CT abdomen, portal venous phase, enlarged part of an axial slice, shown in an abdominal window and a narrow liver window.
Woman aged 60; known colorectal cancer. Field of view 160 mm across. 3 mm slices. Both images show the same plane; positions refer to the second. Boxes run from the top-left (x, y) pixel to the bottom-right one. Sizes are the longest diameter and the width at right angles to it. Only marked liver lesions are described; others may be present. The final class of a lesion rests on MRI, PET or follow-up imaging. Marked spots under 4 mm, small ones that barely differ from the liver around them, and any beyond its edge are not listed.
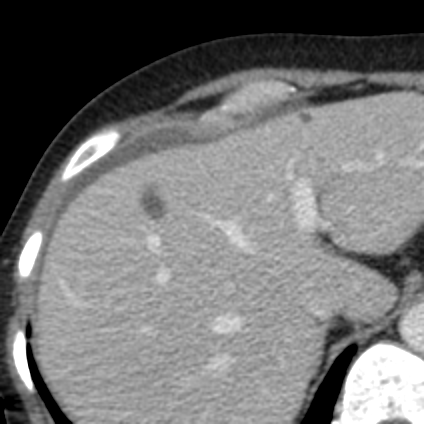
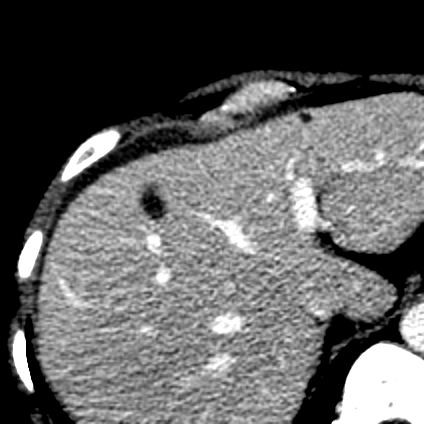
{"findings": "At least two marked liver lesions are seen on this slice. (1) 1.2 x 0.7 cm oval markedly hypoattenuating lesion in the right lobe, within (142, 188) to (163, 217). (2) Hypoattenuating focal lesion, 0.6 cm, in the liver, within (300, 112) to (313, 127). Lesion 2 is too small to characterize on this CT alone.", "appearance": "Lesion 1's attenuation is about 15 HU; the background liver is about 105 HU. It is well circumscribed.", "impression": "Multiple liver lesions, up to 1.2 cm here.", "outcome": "Both were benign."}